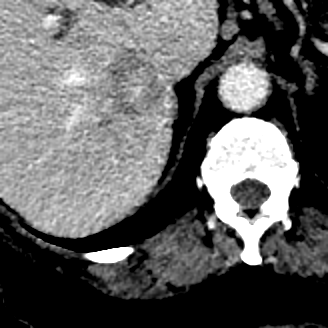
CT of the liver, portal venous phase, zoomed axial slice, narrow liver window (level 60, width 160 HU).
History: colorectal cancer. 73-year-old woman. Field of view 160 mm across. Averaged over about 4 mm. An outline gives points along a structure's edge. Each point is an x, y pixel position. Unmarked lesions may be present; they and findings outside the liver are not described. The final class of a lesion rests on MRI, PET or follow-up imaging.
Liver: There is a mildly hypoattenuating lesion in the liver, measuring about 37 by 28 mm. Its attenuation is about 65 HU; the background liver is about 80 HU. Its edge follows 124,48 133,48 141,52 144,58 151,60 159,74 159,79 167,84 169,105 163,111 134,115 133,113 118,111 114,107 114,100 110,97 110,88 112,87 110,72.
Conclusion: Mildly hypoattenuating lesion of 37 mm in the liver.
Outcome: MRI, PET or follow-up imaging showed it to be benign.